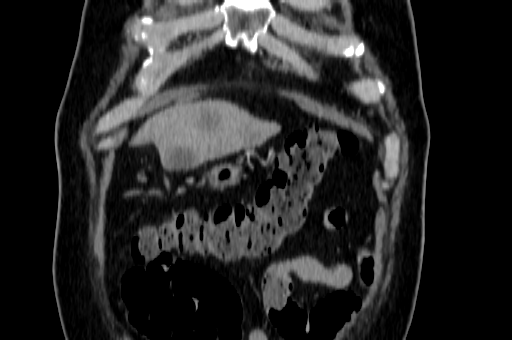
CT abdomen, portal venous phase, coronal reconstruction, soft-tissue window, W 360 L 60.
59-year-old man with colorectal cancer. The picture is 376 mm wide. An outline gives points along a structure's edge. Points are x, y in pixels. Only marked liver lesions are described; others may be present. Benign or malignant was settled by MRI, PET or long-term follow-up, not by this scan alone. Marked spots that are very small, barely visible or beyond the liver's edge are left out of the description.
Liver: At least three marked liver lesions are seen on this plane. (1) Hypoattenuating lesion, 2.5 x 2.1 cm, in the left hepatic lobe, subcapsular, outline 170,147 193,147 194,152 196,153 198,158 198,162 195,162 194,165 190,165 189,168 171,168 171,166 167,164 168,161 165,159 168,157 167,150 169,150. (2) Hypoattenuating focal lesion, 1.7 x 1.6 cm, in the left hepatic lobe, outline 200,112 216,112 217,114 219,114 219,127 222,129 200,129 202,127 202,125 200,124 202,123. (3) 1.2 x 0.8 cm hypoattenuating lesion in the left liver lobe, with the plane passing through its anterior margin, outline 251,126 253,127 251,127 250,129 253,130 255,134 258,134 255,135 254,138 259,140 251,141 250,143 250,140 247,138 246,131 248,131. Lesion 1 measures about 30 HU relative to about 80 HU in the background liver.
Impression: Multiple liver lesions in the left lobe, up to 2.5 cm here. All are hypoattenuating to the liver.
Final classification: All of them proved malignant.